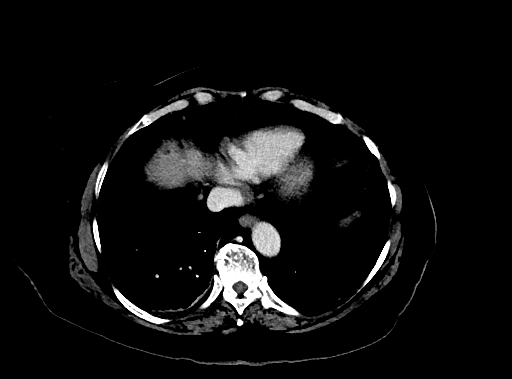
Liver CT with intravenous contrast, portal venous phase, transverse slice, narrow liver window (level 70, width 160 HU).
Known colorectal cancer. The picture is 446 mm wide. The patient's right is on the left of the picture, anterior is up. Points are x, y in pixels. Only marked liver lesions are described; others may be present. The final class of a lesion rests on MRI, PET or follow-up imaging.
This slice shows a hypoattenuating focal lesion of about 8 mm in the liver. It lies at (167, 151). It proved malignant.